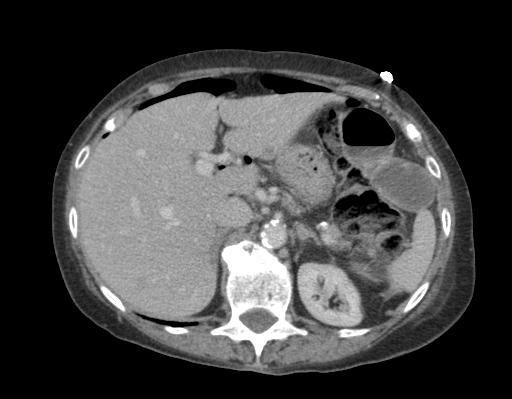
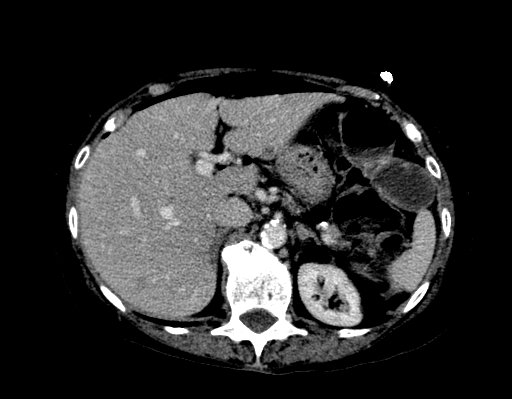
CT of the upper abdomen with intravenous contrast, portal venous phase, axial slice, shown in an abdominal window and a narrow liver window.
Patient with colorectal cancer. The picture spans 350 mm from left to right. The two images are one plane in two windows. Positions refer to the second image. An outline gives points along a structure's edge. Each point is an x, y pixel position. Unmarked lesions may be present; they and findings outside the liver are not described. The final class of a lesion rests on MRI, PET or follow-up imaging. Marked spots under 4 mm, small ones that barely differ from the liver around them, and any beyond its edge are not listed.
FINDINGS: This slice shows a hypoattenuating lesion of about 0.8 cm in the left lobe. It is under 1 cm, too small to characterize on CT. Outline: 266,145 270,145 273,148 274,151 270,155 265,154 263,151 263,148.
Summary: Hypoattenuating lesion of 0.8 cm in the left lobe.
Outcome: On further imaging or long-term follow-up, it proved malignant.